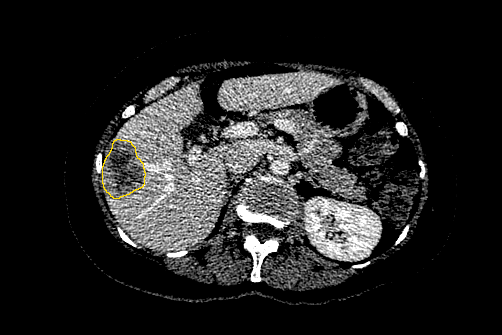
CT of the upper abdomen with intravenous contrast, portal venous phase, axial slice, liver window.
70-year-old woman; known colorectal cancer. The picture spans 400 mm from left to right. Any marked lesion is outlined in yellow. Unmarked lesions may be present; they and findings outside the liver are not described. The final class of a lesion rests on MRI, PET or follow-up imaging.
- Findings: This slice shows a heterogeneous mass of about 46 x 35 mm in the right hepatic lobe.
- Appearance: Its attenuation varies from about 35 to 80 HU, relative to about 105 HU in the background liver. Its attenuation is lowest at the center.
- Impression: Heterogeneous mass in the right hepatic lobe, 46 mm on this slice.
- Outcome: On further imaging or long-term follow-up, it proved malignant.